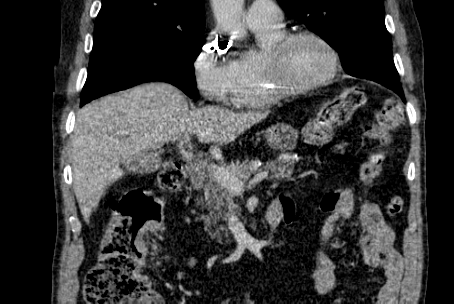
Contrast-enhanced CT of the liver, coronal reformatted image, soft-tissue window.
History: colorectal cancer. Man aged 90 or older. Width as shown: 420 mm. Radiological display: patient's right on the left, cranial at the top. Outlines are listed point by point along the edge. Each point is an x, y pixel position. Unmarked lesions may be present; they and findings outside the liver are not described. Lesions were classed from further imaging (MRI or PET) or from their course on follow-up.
No liver lesion is outlined on this plane. Liver attenuation is about 85 HU.